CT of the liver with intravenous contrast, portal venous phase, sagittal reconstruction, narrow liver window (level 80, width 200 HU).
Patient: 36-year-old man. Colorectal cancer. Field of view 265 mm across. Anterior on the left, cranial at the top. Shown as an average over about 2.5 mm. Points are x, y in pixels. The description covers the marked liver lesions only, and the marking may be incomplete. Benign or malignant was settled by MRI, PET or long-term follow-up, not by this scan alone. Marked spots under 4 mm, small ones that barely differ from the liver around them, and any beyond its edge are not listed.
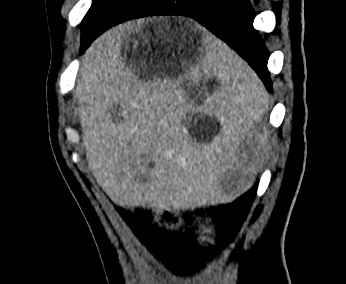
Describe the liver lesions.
This plane shows at least six marked areas in the liver.
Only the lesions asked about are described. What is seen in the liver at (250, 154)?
Hypoattenuating mass in the right lobe, about 70 by 28 mm. It measures about 60 HU relative to about 85 HU in the background liver. It proved malignant.
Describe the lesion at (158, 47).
Heterogeneous mass in the right liver lobe, extending to the liver capsule, about 82 by 62 mm. Most of it measures between 20 and 45 HU, relative to about 80 HU in the background liver. It proved malignant.
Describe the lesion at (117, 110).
Hypoattenuating focal lesion in the right lobe, anteriorly, about 15 by 12 mm. It has about 30 HU lower attenuation than the background liver (55 versus 85 HU). It was classed as malignant.